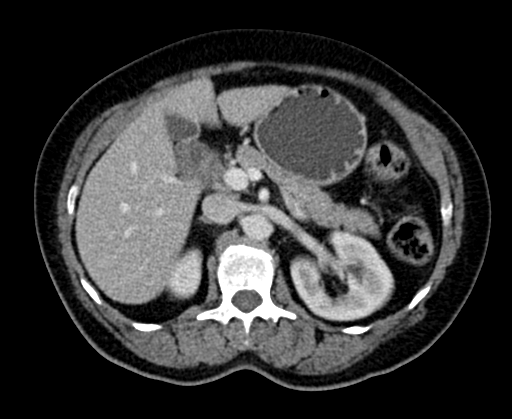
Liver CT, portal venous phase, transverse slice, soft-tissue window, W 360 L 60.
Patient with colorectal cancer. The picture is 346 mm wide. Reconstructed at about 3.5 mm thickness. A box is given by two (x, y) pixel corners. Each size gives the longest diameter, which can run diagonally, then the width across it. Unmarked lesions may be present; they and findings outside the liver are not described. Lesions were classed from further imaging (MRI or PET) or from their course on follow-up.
No focal liver lesion is marked on this slice.